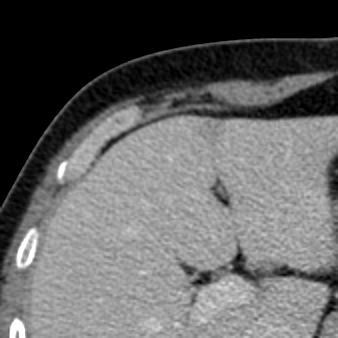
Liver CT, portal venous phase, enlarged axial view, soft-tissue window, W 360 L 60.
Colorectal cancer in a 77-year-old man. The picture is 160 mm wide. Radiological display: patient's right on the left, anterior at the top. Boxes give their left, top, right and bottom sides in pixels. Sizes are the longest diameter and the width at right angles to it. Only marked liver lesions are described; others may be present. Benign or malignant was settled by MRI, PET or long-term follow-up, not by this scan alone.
- Findings: There is a round hypoattenuating lesion in the liver, subcapsular, measuring about 11 by 10 mm.
- Appearance: Its attenuation is about 80 HU; the background liver is about 105 HU.
- Position: It lies within left=196, top=120, right=219, bottom=141.
- Impression: Round hypoattenuating lesion in the liver, 11 mm on this slice.
- Outcome: Benign.